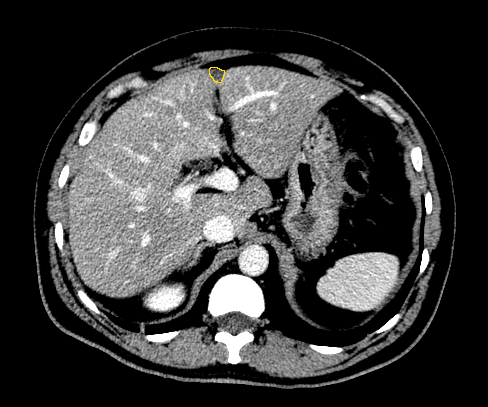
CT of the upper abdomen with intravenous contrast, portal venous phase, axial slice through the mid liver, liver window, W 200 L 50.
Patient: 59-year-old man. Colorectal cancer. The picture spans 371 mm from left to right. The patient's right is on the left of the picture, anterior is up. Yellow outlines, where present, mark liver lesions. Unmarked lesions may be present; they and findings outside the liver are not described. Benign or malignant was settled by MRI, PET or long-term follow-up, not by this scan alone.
Findings: An oval hypoattenuating lesion is seen in the left liver lobe, subcapsular; it measures about 1.0 x 0.7 cm on this slice. It measures about 25 HU relative to about 70 HU in the background liver.
IMPRESSION: Oval hypoattenuating lesion in the left liver lobe, up to 1.0 cm here.
Outcome: Benign lesion.